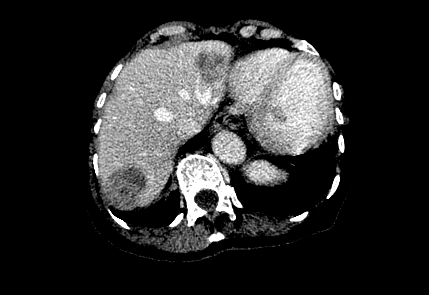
Portal venous CT of the liver, three planes through one lesion, liver window.
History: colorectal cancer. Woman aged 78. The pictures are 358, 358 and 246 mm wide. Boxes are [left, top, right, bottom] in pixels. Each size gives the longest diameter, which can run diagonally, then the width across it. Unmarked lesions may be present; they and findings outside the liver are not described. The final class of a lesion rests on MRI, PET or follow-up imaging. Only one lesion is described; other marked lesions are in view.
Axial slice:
Rounded hypoattenuating lesion in the left lobe, about 2.9 x 2.7 cm. Its attenuation is about 75 HU; the background liver is about 110 HU. Its bounding box is [195, 48, 226, 82].
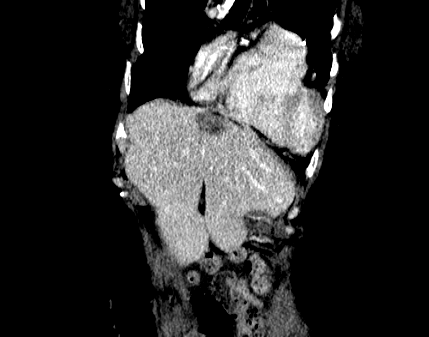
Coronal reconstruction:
2.9 x 2.2 cm. Location on the image: [195, 109, 227, 136].
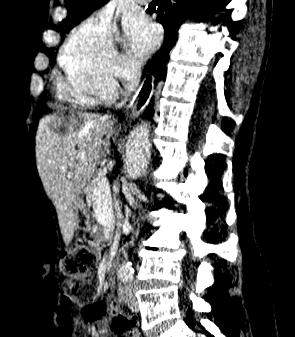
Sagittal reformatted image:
3.1 x 2.3 cm. Its bounding box is [48, 109, 82, 133].
IMPRESSION: Across all its slices, the lesion extends 2.8 cm transverse, 2.9 cm anteroposterior and 2.4 cm craniocaudal, with a volume of about 8.2 mL.
Final class: It proved malignant.